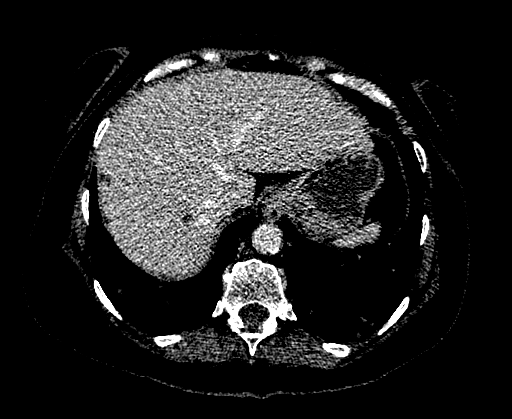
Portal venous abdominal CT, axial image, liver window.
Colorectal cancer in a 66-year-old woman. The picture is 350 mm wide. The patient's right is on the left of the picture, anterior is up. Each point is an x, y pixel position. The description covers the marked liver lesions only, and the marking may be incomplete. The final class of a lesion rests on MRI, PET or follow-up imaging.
Description: Two marked liver lesions are seen on this slice. (1) 11 x 7 mm hypoattenuating lesion in the right liver lobe, subcapsular, at (104, 178). (2) 9 x 7 mm hypoattenuating lesion in the right lobe, with the slice passing through its inferior margin, at (188, 218). Lesion 1 has about 55 HU lower attenuation than the background liver (45 versus 100 HU).
Conclusion: Two liver lesions in the right lobe, the larger 11 mm on this slice.
Outcome: MRI, PET or follow-up imaging showed both to be benign.